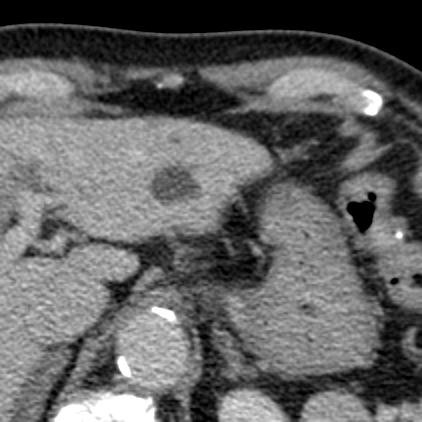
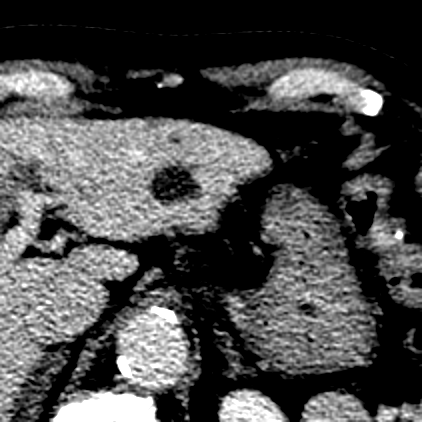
CT abdomen with intravenous contrast, portal venous phase, enlarged part of an axial slice, soft-tissue window, then liver window.
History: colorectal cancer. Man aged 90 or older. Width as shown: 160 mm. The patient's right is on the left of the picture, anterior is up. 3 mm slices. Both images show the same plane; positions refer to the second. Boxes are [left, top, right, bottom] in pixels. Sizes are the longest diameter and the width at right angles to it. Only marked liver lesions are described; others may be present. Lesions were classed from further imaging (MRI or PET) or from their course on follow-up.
FINDINGS: Three marked liver lesions are seen on this slice. (1) Markedly hypoattenuating lesion, 20 x 16 mm, in the left lobe, within [150, 164, 201, 205]. (2) 4 mm hypoattenuating focal lesion in the liver, within [26, 166, 35, 177]. (3) 4 mm hypoattenuating focal lesion in the left lobe, within [170, 134, 179, 143]. Lesions 2 and 3 are too small to characterize on this CT alone. Lesion 1 has about 85 HU lower attenuation than the background liver (5 versus 90 HU). It is well circumscribed.
Summary: Three liver lesions, the largest 20 mm on this slice. All are hypoattenuating to the liver.
Final class: All of them were benign.